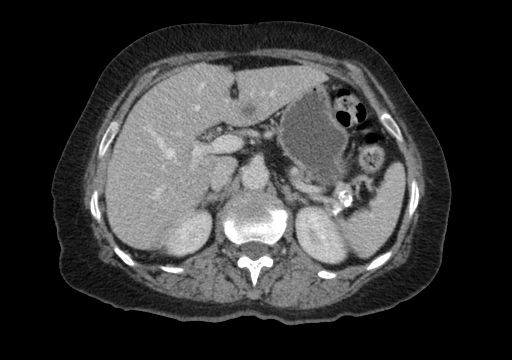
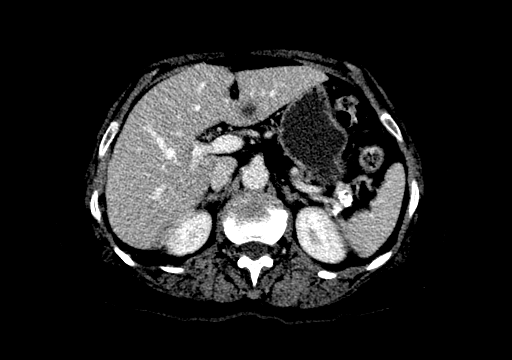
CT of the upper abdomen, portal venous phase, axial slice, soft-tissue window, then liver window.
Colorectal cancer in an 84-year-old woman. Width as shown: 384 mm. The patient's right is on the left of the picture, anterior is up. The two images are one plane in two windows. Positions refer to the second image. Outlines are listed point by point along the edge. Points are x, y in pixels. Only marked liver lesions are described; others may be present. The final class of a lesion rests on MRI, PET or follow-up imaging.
Hypoattenuating lesion in the left lobe, about 1.0 x 0.8 cm. This slice passes through the superior margin of the lesion. It measures about 25 HU relative to about 95 HU in the background liver. Its outline runs through 248,104 251,104 255,107 255,110 252,114 245,114 242,111 244,107. It was classed as benign.